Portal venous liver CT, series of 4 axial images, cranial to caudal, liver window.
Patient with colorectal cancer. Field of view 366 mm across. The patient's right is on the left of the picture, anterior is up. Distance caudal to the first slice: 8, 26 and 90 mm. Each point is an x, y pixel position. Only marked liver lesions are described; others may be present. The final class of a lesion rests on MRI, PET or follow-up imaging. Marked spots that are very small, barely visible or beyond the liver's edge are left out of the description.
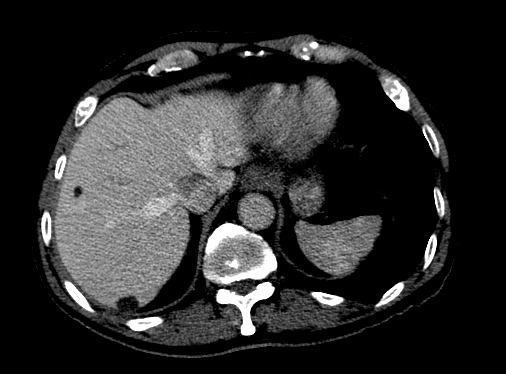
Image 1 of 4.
This slice shows two marked liver lesions. (1) 18 by 12 mm oval markedly hypoattenuating lesion in the right lobe, posteriorly, at (126, 305). (2) Hypoattenuating focal lesion, 9 mm, in the right liver lobe, at (77, 191). Lesion 2 is too small to characterize on this CT alone. Lesion 1's attenuation is about 10 HU; the background liver is about 105 HU. It is well circumscribed.
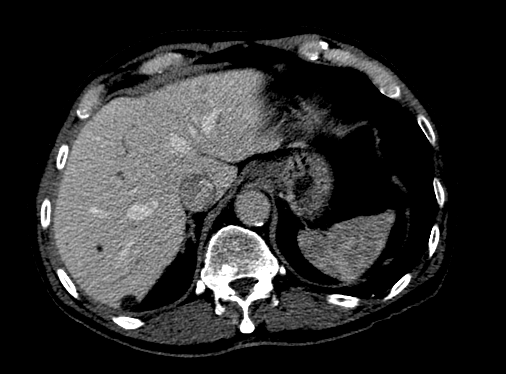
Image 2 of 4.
At least two marked liver lesions are seen on this slice. (1) 14 by 11 mm oval markedly hypoattenuating lesion in the right lobe, posteriorly, subcapsular, at (129, 304). (2) Hypoattenuating focal lesion, 7 mm, in the right liver lobe, posteriorly, at (99, 247). Lesion 2 is under 1 cm, too small to characterize on CT. Lesion 1 measures about 10 HU relative to about 105 HU in the background liver.
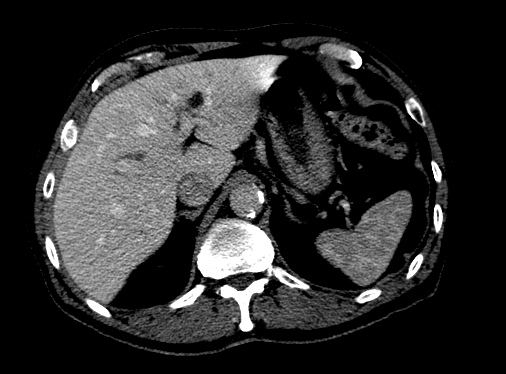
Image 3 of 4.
There is a round hypoattenuating lesion in the left liver lobe, measuring about 15 by 12 mm. Its attenuation is about 20 HU; the background liver is about 110 HU. It is well defined. It lies at (196, 101).
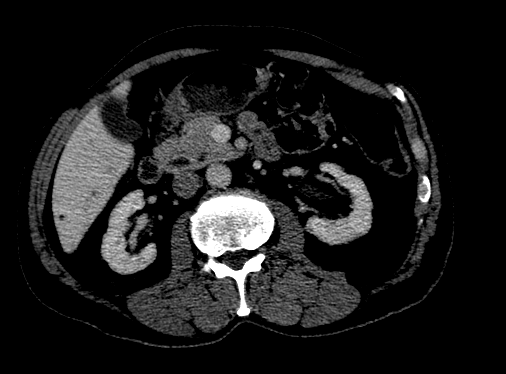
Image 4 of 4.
There is a hypoattenuating lesion in the right lobe, inferiorly, measuring about 6 by 4 mm. It is too small to characterize. Position: (61, 217).
Conclusion: These slices show five marked liver lesions in both lobes. Over all its slices, the largest spans 18 mm transverse, 15 mm anteroposterior and 24 mm craniocaudal, volume about 2.8 mL.
Outcome: All of them were classed as benign on MRI, PET or follow-up.